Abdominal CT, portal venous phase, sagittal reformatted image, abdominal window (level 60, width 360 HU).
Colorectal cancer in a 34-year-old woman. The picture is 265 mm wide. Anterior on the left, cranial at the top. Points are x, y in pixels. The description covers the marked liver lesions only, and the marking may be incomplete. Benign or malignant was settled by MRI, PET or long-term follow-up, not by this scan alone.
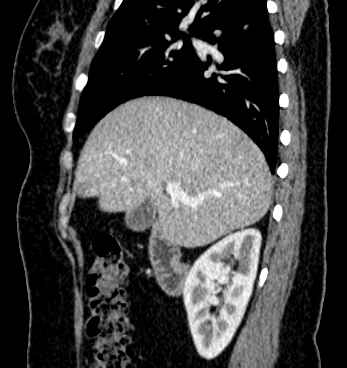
FINDINGS: There is a hypoattenuating lesion in the liver, measuring about 1.0 x 0.8 cm. Its attenuation is about 75 HU; the background liver is about 115 HU. Location on the image: (81, 186).
Conclusion: Hypoattenuating lesion in the liver, up to 1.0 cm here.
Outcome: It proved benign.